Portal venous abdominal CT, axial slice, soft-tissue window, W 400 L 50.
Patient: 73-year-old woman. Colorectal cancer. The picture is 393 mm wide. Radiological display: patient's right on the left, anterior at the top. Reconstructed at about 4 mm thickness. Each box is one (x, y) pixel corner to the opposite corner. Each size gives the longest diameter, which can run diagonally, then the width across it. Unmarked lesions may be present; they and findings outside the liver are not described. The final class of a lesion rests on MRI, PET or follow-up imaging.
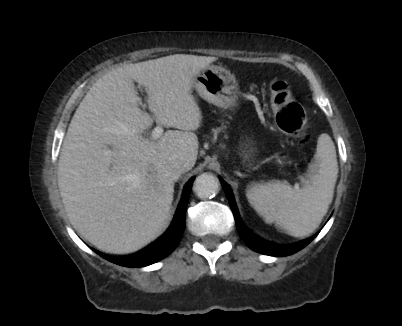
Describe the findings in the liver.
This slice shows an oval hypoattenuating lesion of about 3.4 x 2.0 cm in the liver.
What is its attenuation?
It measures about 60 HU relative to about 85 HU in the background liver.
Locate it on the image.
Position: (143, 164) to (165, 195).
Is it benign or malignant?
MRI, PET or follow-up imaging showed it to be benign.